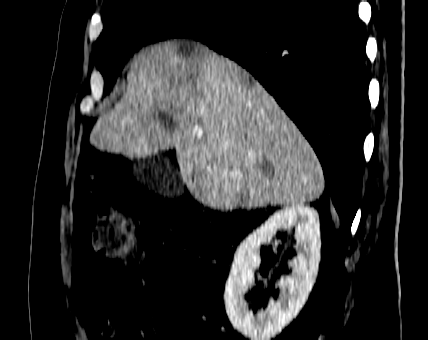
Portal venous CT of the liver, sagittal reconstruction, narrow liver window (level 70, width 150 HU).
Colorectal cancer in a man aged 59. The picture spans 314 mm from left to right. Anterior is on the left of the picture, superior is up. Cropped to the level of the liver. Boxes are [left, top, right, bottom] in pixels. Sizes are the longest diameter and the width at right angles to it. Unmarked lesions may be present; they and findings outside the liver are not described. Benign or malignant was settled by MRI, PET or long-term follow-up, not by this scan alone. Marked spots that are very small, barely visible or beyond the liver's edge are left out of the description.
Findings: At least six marked liver lesions are seen on this plane. (1) Oval heterogeneous lesion, 22 x 16 mm, in the right lobe, subcapsular, within [176, 41, 200, 62]. (2) 22 x 14 mm hypoattenuating focal lesion in the liver, about 40 HU, within [152, 109, 179, 132]. (3) 16 x 13 mm hypoattenuating lesion in the right liver lobe, posteriorly, about 55 HU, within [259, 161, 275, 179]. (4) 20 x 8 mm irregular mildly hypoattenuating lesion in the right lobe, within [189, 169, 204, 195]. (5) 9 x 6 mm hypoattenuating focal lesion in the right lobe, with the plane passing through its right margin, within [239, 193, 247, 203]. (6) Hypoattenuating lesion, 10 x 5 mm, in the right hepatic lobe, with the plane passing through its right margin, within [242, 79, 252, 86]. Lesion 1's attenuation varies from about 25 to 50 HU, relative to about 70 HU in the adjacent liver.
Impression: Multiple liver lesions, up to 22 mm here.
Outcome: MRI, PET or follow-up imaging showed all of them to be malignant.